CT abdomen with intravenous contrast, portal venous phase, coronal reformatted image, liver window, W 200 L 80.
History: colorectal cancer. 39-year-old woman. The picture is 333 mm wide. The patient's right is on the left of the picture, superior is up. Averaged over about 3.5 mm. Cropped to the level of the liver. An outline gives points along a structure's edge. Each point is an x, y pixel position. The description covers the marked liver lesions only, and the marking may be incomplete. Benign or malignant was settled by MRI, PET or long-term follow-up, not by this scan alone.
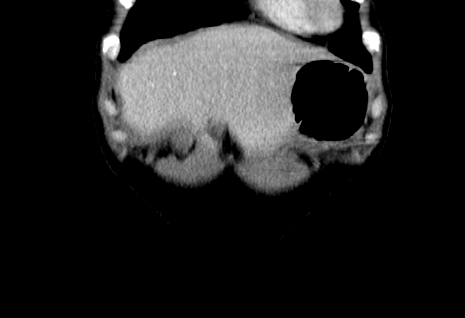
- Findings: There is a hypoattenuating lesion in the left hepatic lobe, measuring about 19 x 8 mm.
- Appearance: Its attenuation is about 60 HU; the background liver is about 105 HU.
- Position: Its edge follows 211,117 213,124 221,124 220,130 217,132 221,137 220,141 217,141 213,138 212,134 214,132 212,131 212,127 207,126 207,119 210,119.
- Impression: Hypoattenuating lesion in the left hepatic lobe, 19 mm on this plane.
- Outcome: Benign lesion.